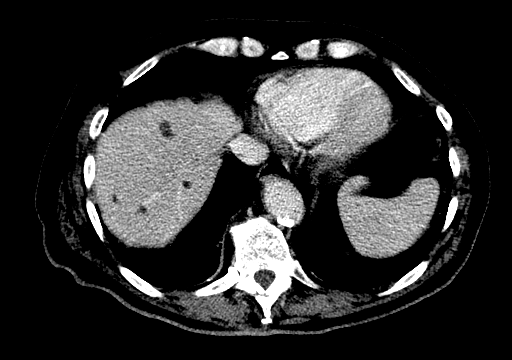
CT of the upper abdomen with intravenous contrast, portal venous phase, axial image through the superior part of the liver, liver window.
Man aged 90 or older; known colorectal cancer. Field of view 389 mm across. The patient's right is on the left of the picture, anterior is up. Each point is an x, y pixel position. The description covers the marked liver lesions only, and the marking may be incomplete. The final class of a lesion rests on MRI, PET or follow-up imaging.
Four focal liver lesions are marked on this slice. (1) Oval hypoattenuating lesion, 16 x 10 mm, in the right hepatic lobe, near the hepatic dome, at (167, 132). (2) Hypoattenuating focal lesion, 8 x 6 mm, in the right lobe, near the hepatic dome, at (187, 183). (3) Hypoattenuating lesion, 8 mm, in the right hepatic lobe, near the hepatic dome, at (143, 210). (4) Hypoattenuating lesion, 6 x 3 mm, in the right liver lobe, near the hepatic dome, at (114, 196). Lesions 2 and 4 are too small to characterize. Lesion 1 measures about 35 HU relative to about 90 HU in the background liver. It is well defined. All of them proved to be benign.